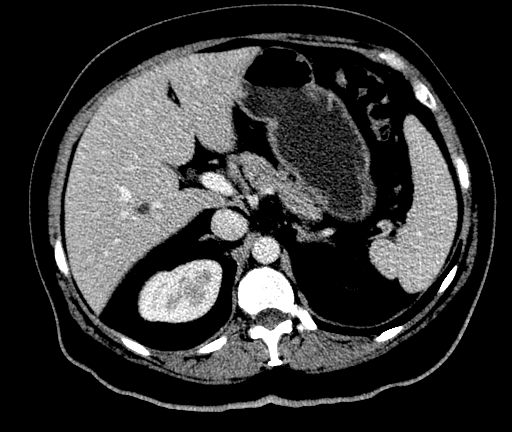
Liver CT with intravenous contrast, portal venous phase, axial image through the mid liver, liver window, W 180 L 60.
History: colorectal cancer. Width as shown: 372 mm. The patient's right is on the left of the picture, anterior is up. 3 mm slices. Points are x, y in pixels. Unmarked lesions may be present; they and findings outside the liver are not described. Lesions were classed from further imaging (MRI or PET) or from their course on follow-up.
Findings: This slice shows a markedly hypoattenuating lesion of about 1.2 x 0.9 cm in the right liver lobe. It measures about 20 HU relative to about 90 HU in the background liver. It is well circumscribed. Position: (143, 209).
Conclusion: Markedly hypoattenuating lesion in the right liver lobe, up to 1.2 cm here.
Result of further work-up: Benign.